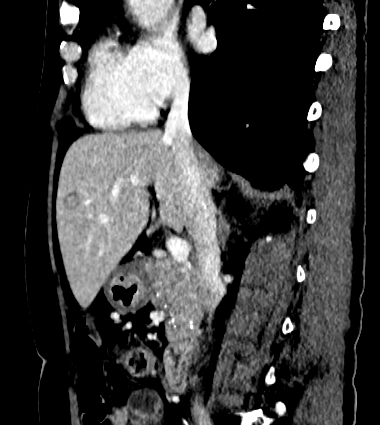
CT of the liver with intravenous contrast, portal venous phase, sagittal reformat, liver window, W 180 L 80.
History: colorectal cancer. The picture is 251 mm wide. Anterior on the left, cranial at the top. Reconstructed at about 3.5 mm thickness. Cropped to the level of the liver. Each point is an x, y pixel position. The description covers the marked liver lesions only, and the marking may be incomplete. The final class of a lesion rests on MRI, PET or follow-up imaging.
Mildly hypoattenuating focal lesion in the left liver lobe, about 1.4 x 1.2 cm. It has about 15 HU lower attenuation than the background liver (90 versus 105 HU). Location on the image: (71, 201). It was classed as malignant on MRI, PET or follow-up.